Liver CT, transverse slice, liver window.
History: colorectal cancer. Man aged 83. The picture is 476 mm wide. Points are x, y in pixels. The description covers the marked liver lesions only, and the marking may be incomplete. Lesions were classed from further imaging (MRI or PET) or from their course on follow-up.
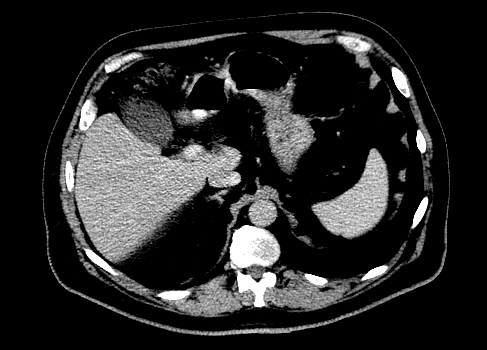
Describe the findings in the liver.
Hypoattenuating lesion in the liver, about 4 mm. This slice passes through the inferior margin of the lesion.
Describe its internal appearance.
It is too small to characterize.
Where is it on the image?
Position: (219, 150).
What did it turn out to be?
It was classed as benign on MRI, PET or follow-up.